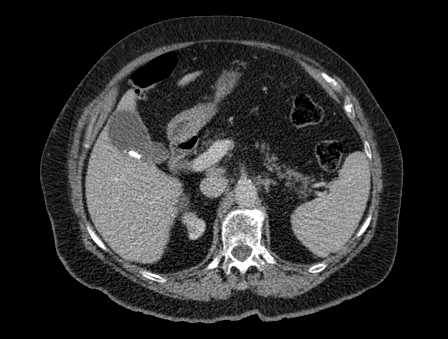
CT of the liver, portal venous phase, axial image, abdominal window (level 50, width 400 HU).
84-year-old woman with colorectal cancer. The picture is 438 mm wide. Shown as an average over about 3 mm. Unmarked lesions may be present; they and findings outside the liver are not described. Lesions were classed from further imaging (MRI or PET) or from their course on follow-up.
FINDINGS: An oval markedly hypoattenuating lesion is seen in the right hepatic lobe, in its inferior part, subcapsular; it measures about 15 x 11 mm on this slice. This is a slice through the inferior margin of the lesion. Its attenuation is about 10 HU; the background liver is about 80 HU.
Impression: Oval markedly hypoattenuating lesion of 15 mm in the right hepatic lobe.
Result of further work-up: It proved benign.